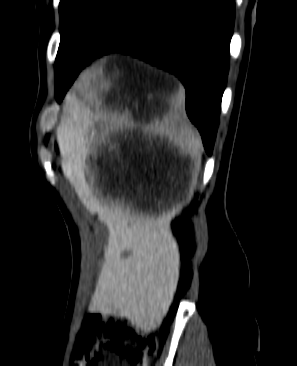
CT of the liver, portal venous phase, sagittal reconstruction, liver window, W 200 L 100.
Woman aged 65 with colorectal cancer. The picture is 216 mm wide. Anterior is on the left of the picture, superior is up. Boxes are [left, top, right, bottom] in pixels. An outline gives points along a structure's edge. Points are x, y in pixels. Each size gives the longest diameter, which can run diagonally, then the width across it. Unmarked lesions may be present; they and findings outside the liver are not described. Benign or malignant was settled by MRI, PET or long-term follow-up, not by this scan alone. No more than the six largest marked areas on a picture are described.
FINDINGS: This plane shows three marked areas in the liver. Areas 1 and 2 join outside this plane. (1) 88 by 67 mm heterogeneous mass in the right lobe, outline 127,129 175,140 171,145 190,160 192,186 186,200 161,214 138,214 129,205 109,205 96,197 89,157 97,153 101,143 89,142 93,135 88,132. (2) 56 by 53 mm hypoattenuating mass lesion in the right lobe, extending to the liver capsule, about 25 HU, outline 113,52 124,52 125,55 140,58 149,66 157,66 162,72 172,74 173,79 176,80 176,87 159,117 139,123 138,120 131,120 131,115 118,112 112,106 105,106 103,91 108,84 105,58. (3) Hypoattenuating lesion, 9 by 4 mm, in the right hepatic lobe, with the plane passing through its right margin, within [118, 251, 130, 255]. Area 1 measures mostly 20 to 45 HU, relative to about 100 HU in the adjacent liver.
IMPRESSION: Multiple liver lesions, up to 88 mm here.
Outcome: On further imaging or long-term follow-up, all of them proved malignant.